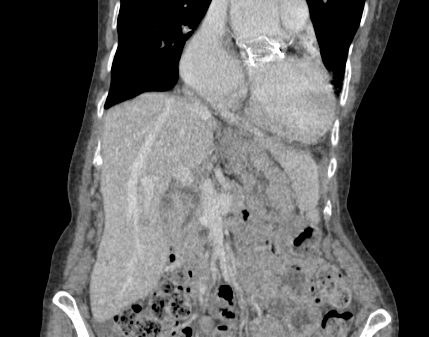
Liver CT with intravenous contrast, portal venous phase, coronal reformat, soft-tissue window.
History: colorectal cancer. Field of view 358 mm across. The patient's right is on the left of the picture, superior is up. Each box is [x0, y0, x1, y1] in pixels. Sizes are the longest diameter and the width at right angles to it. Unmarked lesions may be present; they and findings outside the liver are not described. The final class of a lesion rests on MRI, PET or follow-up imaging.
Description: This plane shows a round hypoattenuating lesion of about 1.1 x 0.9 cm in the liver. Its attenuation is about 75 HU; the background liver is about 110 HU. It lies within [138, 216, 150, 226].
IMPRESSION: Round hypoattenuating lesion of 1.1 cm in the liver.
Final classification: Malignant lesion.